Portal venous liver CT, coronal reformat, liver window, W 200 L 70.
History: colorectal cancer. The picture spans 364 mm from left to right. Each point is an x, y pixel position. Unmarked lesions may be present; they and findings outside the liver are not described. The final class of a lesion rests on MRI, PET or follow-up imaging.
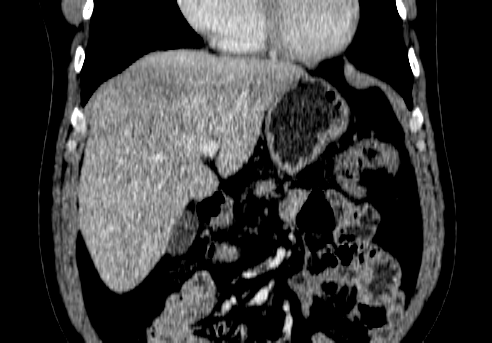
No liver lesion is outlined on this plane. The liver measures about 85 HU.